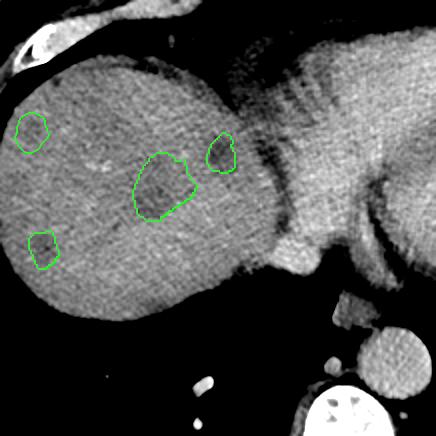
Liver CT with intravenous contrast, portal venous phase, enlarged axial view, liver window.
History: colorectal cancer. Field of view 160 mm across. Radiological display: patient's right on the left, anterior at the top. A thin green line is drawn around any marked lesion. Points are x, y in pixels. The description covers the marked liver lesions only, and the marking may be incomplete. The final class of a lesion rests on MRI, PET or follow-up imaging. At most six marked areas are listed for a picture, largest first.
- Findings: This slice shows four marked liver lesions. (1) Mildly hypoattenuating focal lesion, 26 x 21 mm, in the liver, at (163, 184). (2) 14 x 10 mm ovoid hypoattenuating lesion in the liver, at (221, 157). (3) 13 x 10 mm mildly hypoattenuating lesion in the right hepatic lobe, at (42, 245). (4) 11 x 8 mm mildly hypoattenuating focal lesion in the right liver lobe, at (31, 132).
- Appearance: Lesion 1's attenuation is about 65 HU; the background liver is about 75 HU.
- Impression: Four liver lesions, the largest 26 mm on this slice. All are hypoattenuating to the liver.
- Outcome: All of them proved malignant.